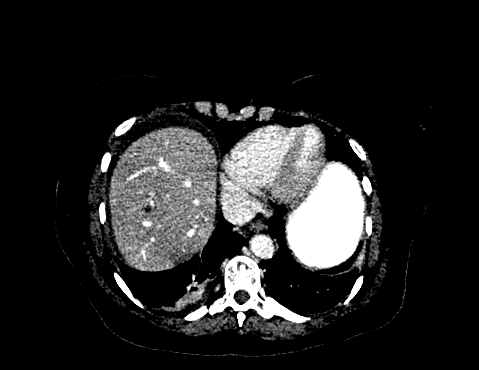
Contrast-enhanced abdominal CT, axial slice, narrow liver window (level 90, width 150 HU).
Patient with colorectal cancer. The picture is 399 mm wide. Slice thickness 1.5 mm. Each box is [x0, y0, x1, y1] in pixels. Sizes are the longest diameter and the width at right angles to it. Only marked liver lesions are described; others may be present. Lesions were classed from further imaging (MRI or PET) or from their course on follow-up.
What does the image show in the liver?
A hypoattenuating lesion is seen in the right lobe; it measures about 0.9 cm on this slice.
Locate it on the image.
Location on the image: [143, 204, 152, 213].
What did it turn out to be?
MRI, PET or follow-up imaging showed it to be benign.